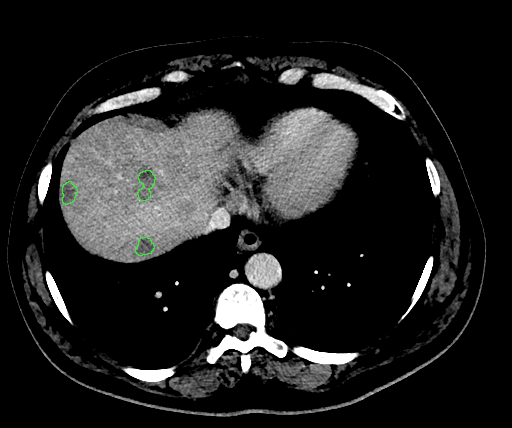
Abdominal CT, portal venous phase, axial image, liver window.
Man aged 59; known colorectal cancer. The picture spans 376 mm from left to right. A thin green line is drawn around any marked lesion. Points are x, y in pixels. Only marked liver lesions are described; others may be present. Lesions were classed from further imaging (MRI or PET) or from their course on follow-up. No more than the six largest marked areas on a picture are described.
FINDINGS: This slice shows three marked liver lesions. (1) 2.2 x 1.0 cm irregular hypoattenuating lesion in the liver, at (147, 178). (2) Hypoattenuating lesion, 1.6 x 1.0 cm, in the right lobe, at (69, 190). (3) Hypoattenuating focal lesion, 1.3 x 1.1 cm, in the right hepatic lobe, at (145, 246). Lesion 1 measures about 60 HU relative to about 80 HU in the background liver.
Impression: Multiple liver lesions, up to 2.2 cm here. All are hypoattenuating to the liver.
Outcome: All of them were classed as malignant on MRI, PET or follow-up.